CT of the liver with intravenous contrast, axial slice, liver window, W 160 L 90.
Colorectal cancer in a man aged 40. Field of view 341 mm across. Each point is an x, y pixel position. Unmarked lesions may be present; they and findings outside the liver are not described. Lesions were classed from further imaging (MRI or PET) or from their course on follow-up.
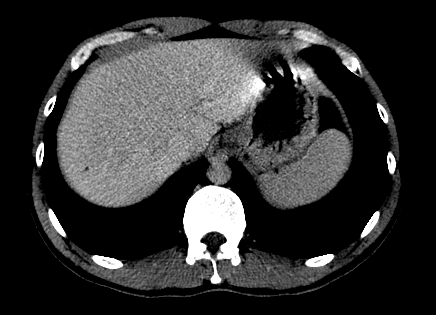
FINDINGS: This slice shows a hypoattenuating focal lesion of about 0.6 cm in the right liver lobe. It is too small to characterize on this CT alone. It lies at (86, 168).
Impression: Hypoattenuating focal lesion of 0.6 cm in the right liver lobe.
Outcome: On further imaging or long-term follow-up, it proved benign.